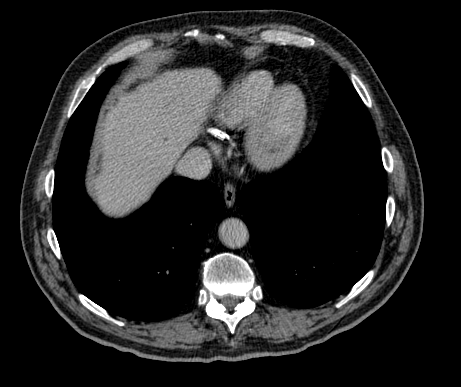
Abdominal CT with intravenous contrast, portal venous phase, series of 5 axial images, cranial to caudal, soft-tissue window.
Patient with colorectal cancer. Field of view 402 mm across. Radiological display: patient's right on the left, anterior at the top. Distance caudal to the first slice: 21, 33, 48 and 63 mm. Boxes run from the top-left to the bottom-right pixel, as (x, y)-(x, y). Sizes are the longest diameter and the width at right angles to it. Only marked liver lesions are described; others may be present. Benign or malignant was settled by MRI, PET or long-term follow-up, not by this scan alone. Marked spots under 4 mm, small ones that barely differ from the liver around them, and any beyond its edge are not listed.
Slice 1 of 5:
Hypoattenuating lesion in the liver, near the dome, about 7 x 5 mm. It is too small to characterize on this CT alone. Position: (163, 136)-(169, 142).
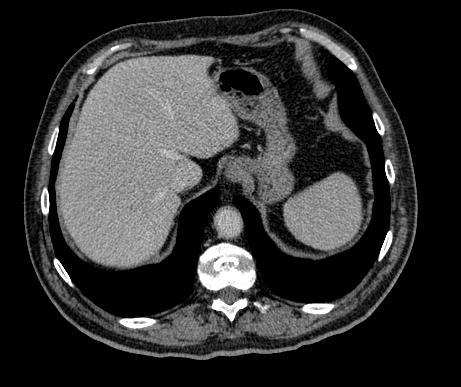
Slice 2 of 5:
This slice shows a hypoattenuating focal lesion of about 7 x 5 mm in the right lobe. It is under 1 cm, too small to characterize on CT. It lies within (130, 204)-(135, 210).
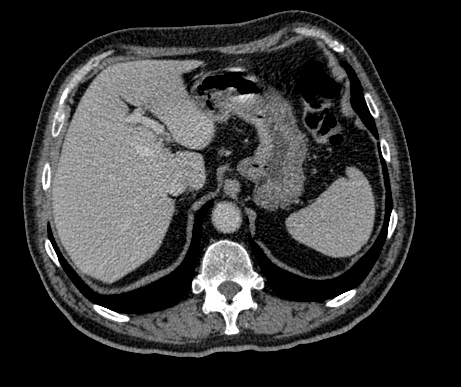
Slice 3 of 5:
No liver lesion was outlined on this slice. The liver measures about 95 HU.
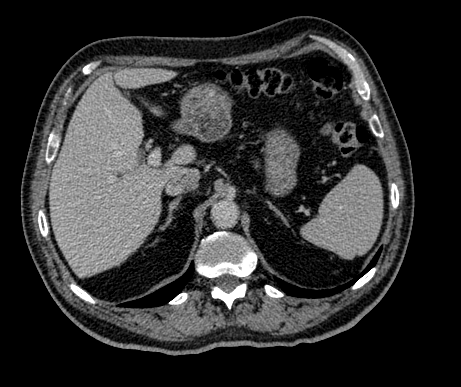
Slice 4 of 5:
No focal lesion was marked in the liver shown. Liver attenuation is about 95 HU.
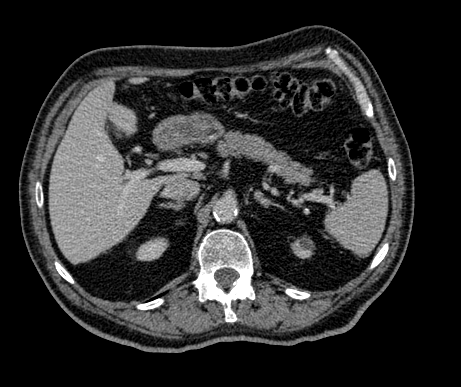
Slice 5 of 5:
No liver lesion is outlined on this slice. The liver measures about 100 HU.
IMPRESSION: One marked liver lesion is seen on these slices.
Outcome: It was classed as benign on MRI, PET or follow-up.